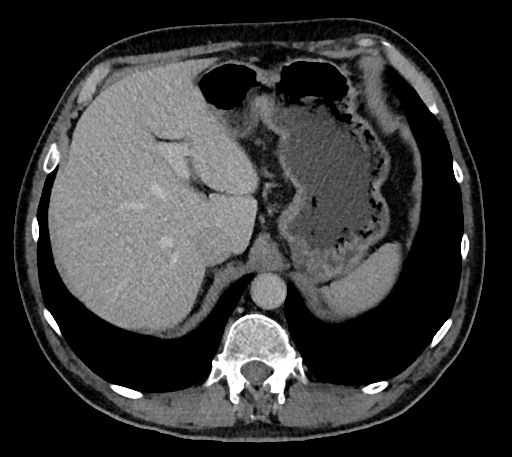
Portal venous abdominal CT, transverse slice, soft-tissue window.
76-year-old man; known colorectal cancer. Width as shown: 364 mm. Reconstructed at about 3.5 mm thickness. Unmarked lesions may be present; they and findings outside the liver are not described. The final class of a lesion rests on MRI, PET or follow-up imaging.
{"findings": "No liver lesion was outlined on this slice. The liver measures about 90 HU."}